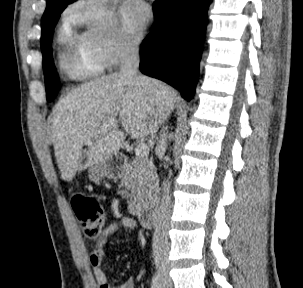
Liver CT with intravenous contrast, sagittal reconstruction, abdominal window (level 50, width 350 HU).
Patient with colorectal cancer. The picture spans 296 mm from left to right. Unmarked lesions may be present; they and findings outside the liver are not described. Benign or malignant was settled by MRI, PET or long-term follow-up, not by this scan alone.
Findings: There is an ovoid hypoattenuating lesion in the liver, measuring about 1.6 x 0.9 cm. It has about 35 HU lower attenuation than the background liver (55 versus 90 HU).
Conclusion: Ovoid hypoattenuating lesion in the liver, up to 1.6 cm here.
Final classification: It proved malignant.